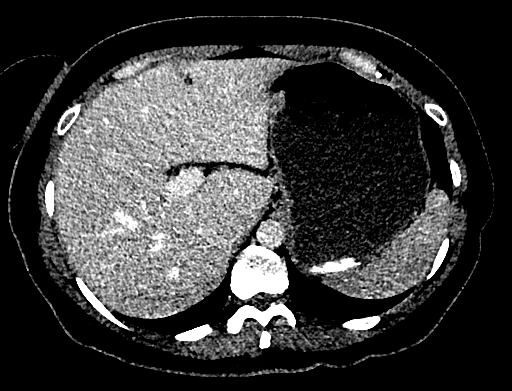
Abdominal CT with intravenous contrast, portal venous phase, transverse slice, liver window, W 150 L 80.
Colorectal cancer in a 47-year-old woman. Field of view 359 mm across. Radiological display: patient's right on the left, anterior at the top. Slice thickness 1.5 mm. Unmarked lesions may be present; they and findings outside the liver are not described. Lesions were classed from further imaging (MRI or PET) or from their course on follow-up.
Findings: An ovoid mildly hypoattenuating focal lesion is seen in the liver; it measures about 15 by 9 mm on this slice. It measures about 80 HU relative to about 100 HU in the background liver.
Impression: Ovoid mildly hypoattenuating focal lesion in the liver, up to 15 mm here.
Outcome: Benign lesion.